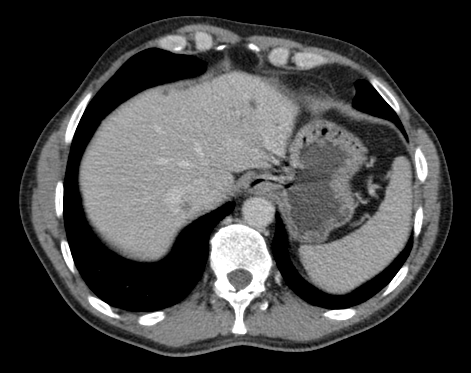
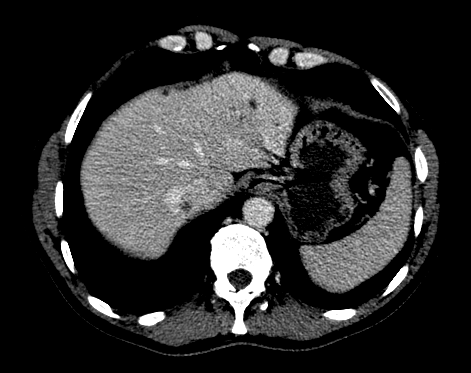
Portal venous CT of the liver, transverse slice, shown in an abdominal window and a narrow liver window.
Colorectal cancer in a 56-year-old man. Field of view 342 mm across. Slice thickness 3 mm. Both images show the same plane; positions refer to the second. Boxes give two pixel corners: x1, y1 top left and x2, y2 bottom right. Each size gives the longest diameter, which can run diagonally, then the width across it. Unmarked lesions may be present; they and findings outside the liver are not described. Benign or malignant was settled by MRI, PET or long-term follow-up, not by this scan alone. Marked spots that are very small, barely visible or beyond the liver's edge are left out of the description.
This slice shows at least four marked liver lesions. (1) 8 by 6 mm hypoattenuating focal lesion in the left hepatic lobe, within x1=249 y1=99 x2=257 y2=109. (2) Hypoattenuating lesion, 7 mm, in the liver, within x1=182 y1=202 x2=190 y2=211. (3) 6 mm hypoattenuating focal lesion in the liver, within x1=162 y1=89 x2=168 y2=96. (4) 4 mm hypoattenuating lesion in the left liver lobe, within x1=275 y1=121 x2=279 y2=125. They are under 1 cm, too small to characterize on CT. On further imaging or long-term follow-up, all of them proved benign.